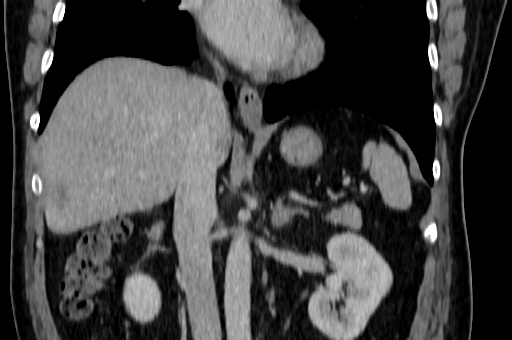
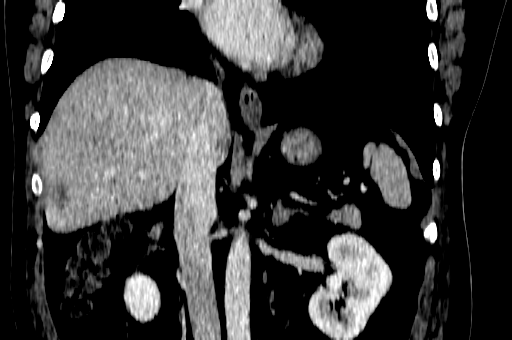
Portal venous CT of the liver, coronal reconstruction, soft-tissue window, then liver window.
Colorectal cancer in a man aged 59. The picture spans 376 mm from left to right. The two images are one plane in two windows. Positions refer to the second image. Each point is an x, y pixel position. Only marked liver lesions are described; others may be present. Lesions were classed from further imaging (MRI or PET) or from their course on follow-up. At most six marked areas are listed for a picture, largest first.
- Findings: Two focal liver lesions are marked on this plane. (1) 1.8 x 1.4 cm hypoattenuating lesion in the right lobe, at (59, 195). (2) 1.0 x 0.4 cm hypoattenuating lesion in the liver, at (220, 141).
- Appearance: Lesion 1 has about 25 HU lower attenuation than the background liver (55 versus 80 HU).
- Impression: Two liver lesions, the larger 1.8 cm on this plane.
- Outcome: On further imaging or long-term follow-up, both proved malignant.